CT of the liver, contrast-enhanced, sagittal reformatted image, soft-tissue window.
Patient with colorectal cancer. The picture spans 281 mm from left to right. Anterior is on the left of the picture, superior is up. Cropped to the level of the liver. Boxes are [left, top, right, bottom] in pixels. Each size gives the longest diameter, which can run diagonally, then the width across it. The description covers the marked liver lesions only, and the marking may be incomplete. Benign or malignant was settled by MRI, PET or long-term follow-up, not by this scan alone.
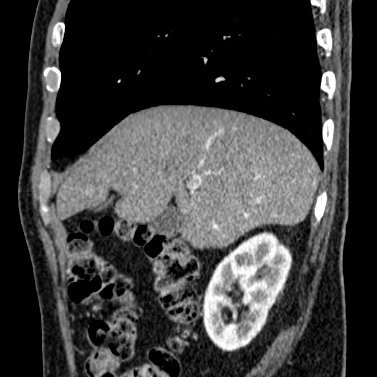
No focal liver lesion is marked on this plane. Liver attenuation is about 75 HU.